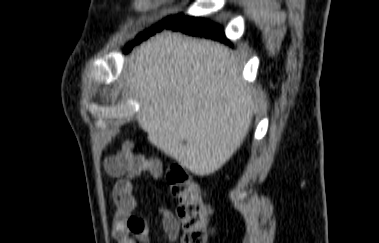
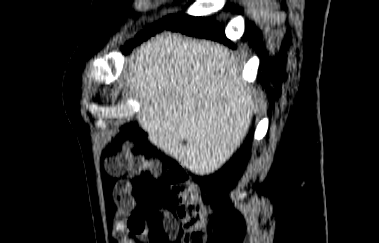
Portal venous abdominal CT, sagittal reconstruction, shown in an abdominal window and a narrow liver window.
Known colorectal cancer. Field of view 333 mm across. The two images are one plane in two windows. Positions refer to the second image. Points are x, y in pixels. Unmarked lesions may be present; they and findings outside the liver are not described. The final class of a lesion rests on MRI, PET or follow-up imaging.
FINDINGS: A hypoattenuating lesion is seen in the right liver lobe; it measures about 0.9 x 0.7 cm on this plane. It is too small to characterize on this CT alone. It lies at (183, 142).
Conclusion: Hypoattenuating lesion in the right liver lobe, 0.9 cm on this plane.
Outcome: It was classed as benign on MRI, PET or follow-up.